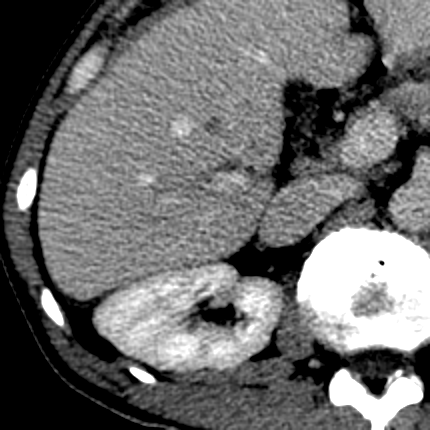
CT of the liver with intravenous contrast, portal venous phase, enlarged part of an axial slice, liver window.
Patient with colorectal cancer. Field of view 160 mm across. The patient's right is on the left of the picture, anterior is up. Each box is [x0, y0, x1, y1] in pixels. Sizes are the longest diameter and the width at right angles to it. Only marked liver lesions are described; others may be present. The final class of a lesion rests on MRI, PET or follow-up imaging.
A hypoattenuating lesion is seen in the right liver lobe; it measures about 7 by 5 mm on this slice. It is under 1 cm, too small to characterize on CT. Location on the image: [204, 118, 219, 133]. MRI, PET or follow-up imaging showed it to be malignant.